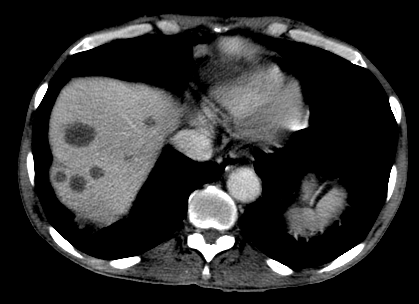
CT abdomen, portal venous phase, three planes through one lesion, liver window, W 200 L 80.
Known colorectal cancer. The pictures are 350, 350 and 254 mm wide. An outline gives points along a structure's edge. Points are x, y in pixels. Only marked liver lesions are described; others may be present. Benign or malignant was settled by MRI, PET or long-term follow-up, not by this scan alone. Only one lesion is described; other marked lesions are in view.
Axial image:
Hypoattenuating focal lesion in the right liver lobe, about 28 by 23 mm. It measures about 30 HU relative to about 90 HU in the background liver. It is well defined. Its outline runs through (75, 121) (82, 122) (94, 129) (95, 136) (89, 145) (84, 147) (73, 147) (66, 143) (63, 139) (63, 128) (67, 124).
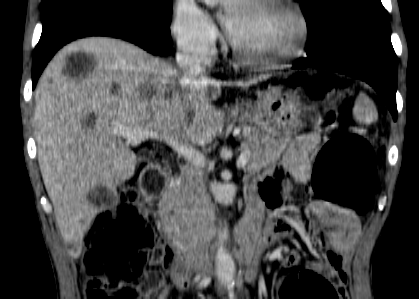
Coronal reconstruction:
31 by 29 mm. Its edge follows (67, 50) (86, 50) (87, 53) (94, 55) (96, 60) (95, 66) (92, 69) (91, 73) (89, 73) (88, 76) (86, 76) (83, 80) (75, 80) (74, 78) (69, 78) (68, 76) (64, 76) (62, 68) (63, 55) (64, 53) (67, 52).
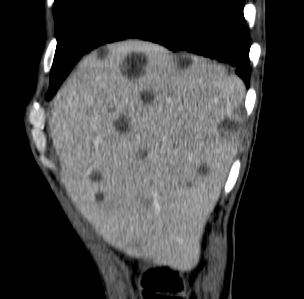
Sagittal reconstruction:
28 by 23 mm. Outline: (131, 50) (143, 50) (143, 52) (146, 53) (148, 57) (146, 71) (142, 74) (142, 76) (138, 76) (135, 80) (129, 80) (128, 78) (126, 78) (122, 73) (121, 68) (121, 62) (123, 61) (125, 55) (130, 53).
IMPRESSION: Over all its slices, the lesion spans 29 mm transverse, 23 mm anteroposterior and 26 mm craniocaudal, volume about 9 mL.
Final class: Malignant.